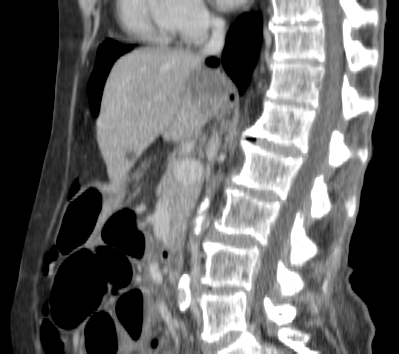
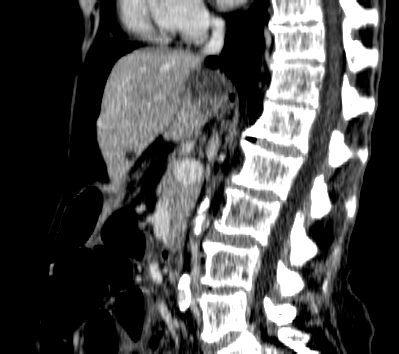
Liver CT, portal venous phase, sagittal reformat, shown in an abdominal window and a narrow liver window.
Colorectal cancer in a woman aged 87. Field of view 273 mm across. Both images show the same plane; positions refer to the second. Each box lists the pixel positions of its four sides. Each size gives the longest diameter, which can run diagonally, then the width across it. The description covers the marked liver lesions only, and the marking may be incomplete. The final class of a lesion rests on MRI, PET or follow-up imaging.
- Findings: Two marked liver lesions are seen on this plane. (1) Heterogeneous mass, 36 x 32 mm, in the liver, subcapsular, within left=183, top=64, right=228, bottom=113. (2) Hypoattenuating lesion, 9 x 7 mm, in the left liver lobe, within left=126, top=149, right=137, bottom=157.
- Appearance: Lesion 1's attenuation varies from about 30 to 60 HU, relative to about 90 HU in the background liver.
- Impression: Two liver lesions, the larger 36 mm on this plane.
- Outcome: On further imaging or long-term follow-up, both proved malignant.